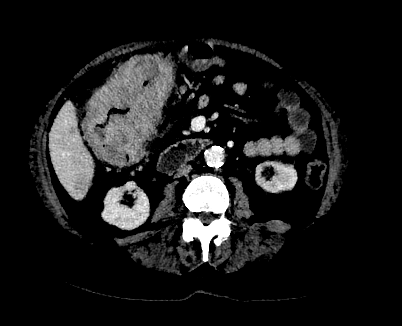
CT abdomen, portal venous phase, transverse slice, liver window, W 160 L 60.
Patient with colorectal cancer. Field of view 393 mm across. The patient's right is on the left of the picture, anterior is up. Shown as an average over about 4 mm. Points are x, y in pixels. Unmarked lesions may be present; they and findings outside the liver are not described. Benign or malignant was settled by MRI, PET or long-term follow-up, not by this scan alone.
This slice shows two marked liver lesions. (1) Mildly hypoattenuating lesion, 19 by 15 mm, in the right lobe, at (81, 181). (2) 8 by 6 mm hypoattenuating lesion in the right liver lobe, at (72, 130). Lesion 2 is under 1 cm, too small to characterize on CT. Lesion 1's attenuation is about 75 HU; the background liver is about 90 HU. On further imaging or long-term follow-up, both proved benign.